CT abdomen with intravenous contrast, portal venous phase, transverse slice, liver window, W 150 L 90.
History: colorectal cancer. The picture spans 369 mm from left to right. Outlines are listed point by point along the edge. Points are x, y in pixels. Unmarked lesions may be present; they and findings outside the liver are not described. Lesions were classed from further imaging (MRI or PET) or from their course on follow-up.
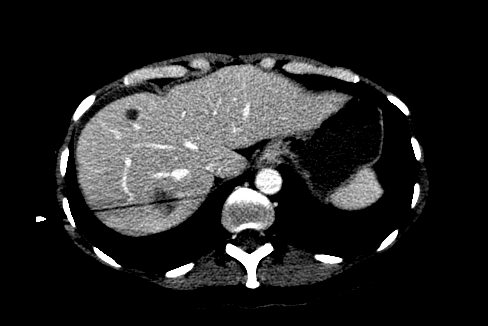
Two focal liver lesions are marked on this slice. (1) 2.1 x 1.7 cm heterogeneous focal lesion in the right lobe, outline (158, 190) (169, 192) (179, 199) (176, 208) (171, 213) (164, 213) (153, 205) (152, 200) (154, 193). (2) 1.1 x 0.9 cm round hypoattenuating lesion in the right hepatic lobe, anteriorly, outline (129, 109) (136, 109) (138, 111) (138, 116) (135, 120) (130, 120) (126, 117) (125, 113). Lesion 1 measures mostly 35 to 60 HU, relative to about 95 HU in the background liver. Malignant: lesion 1. Benign: lesion 2.